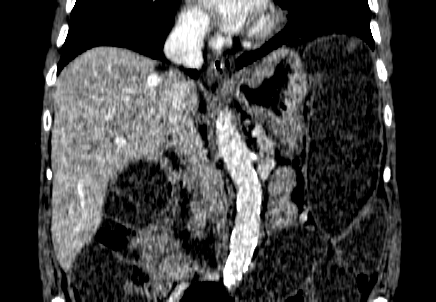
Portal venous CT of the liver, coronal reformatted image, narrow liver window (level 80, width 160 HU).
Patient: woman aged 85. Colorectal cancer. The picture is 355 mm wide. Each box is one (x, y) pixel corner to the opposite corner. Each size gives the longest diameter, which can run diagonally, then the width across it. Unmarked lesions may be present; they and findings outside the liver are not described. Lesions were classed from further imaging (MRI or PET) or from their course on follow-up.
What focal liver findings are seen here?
This plane shows an ovoid markedly hypoattenuating lesion of about 13 x 9 mm in the liver, near the hepatic dome.
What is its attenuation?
It measures about 0 HU relative to about 95 HU in the background liver. Its margin is well defined.
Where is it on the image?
Its bounding box is (155, 64) to (169, 73).
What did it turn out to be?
On further imaging or long-term follow-up, it proved benign.